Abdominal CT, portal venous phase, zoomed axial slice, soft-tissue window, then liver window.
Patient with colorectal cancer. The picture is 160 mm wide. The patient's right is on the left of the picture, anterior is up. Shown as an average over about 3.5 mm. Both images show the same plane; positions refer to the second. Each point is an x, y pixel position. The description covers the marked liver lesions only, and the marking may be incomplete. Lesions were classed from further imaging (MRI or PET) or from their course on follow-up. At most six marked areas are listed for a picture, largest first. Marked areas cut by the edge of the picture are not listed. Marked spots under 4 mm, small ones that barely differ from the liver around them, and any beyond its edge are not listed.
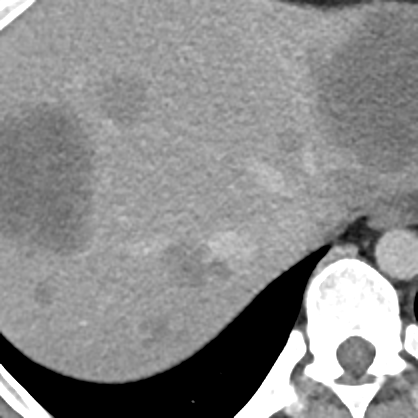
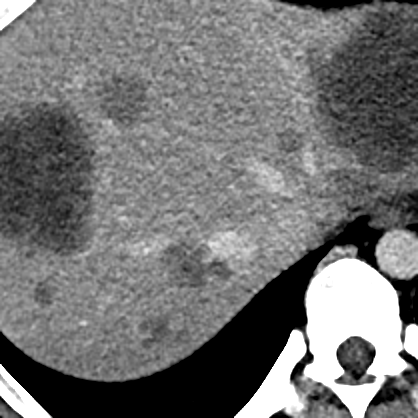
Liver: At least four marked liver lesions are seen on this slice. (1) Hypoattenuating focal lesion, 19 x 18 mm, in the right hepatic lobe, at (123, 99). (2) 25 x 15 mm hypoattenuating lesion in the right hepatic lobe, about 60 HU, at (186, 263). (3) 10 x 10 mm hypoattenuating lesion in the right liver lobe, posteriorly, about 45 HU, with the slice passing through its inferior margin, at (160, 331). (4) Hypoattenuating focal lesion, 7 mm, in the right liver lobe, at (43, 294). Lesion 4 is too small to characterize. Lesion 1 has about 25 HU lower attenuation than the background liver (60 versus 85 HU).
Conclusion: Multiple liver lesions in the right lobe, up to 25 mm here. All are hypoattenuating to the liver.
Final class: All of them were malignant.